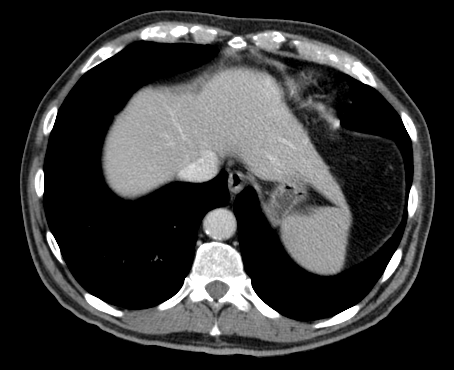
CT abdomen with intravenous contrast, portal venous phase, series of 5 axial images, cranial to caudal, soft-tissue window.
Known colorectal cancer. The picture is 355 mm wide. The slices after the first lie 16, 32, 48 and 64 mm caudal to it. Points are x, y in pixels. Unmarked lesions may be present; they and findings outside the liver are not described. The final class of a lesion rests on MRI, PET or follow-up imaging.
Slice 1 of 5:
No liver lesion is outlined on this slice. Liver attenuation is about 105 HU.
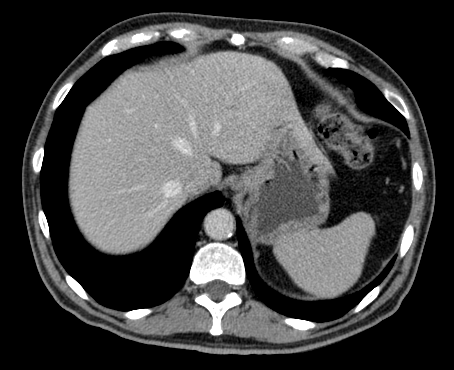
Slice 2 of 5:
No focal liver lesion is marked on this slice. The liver measures about 95 HU.
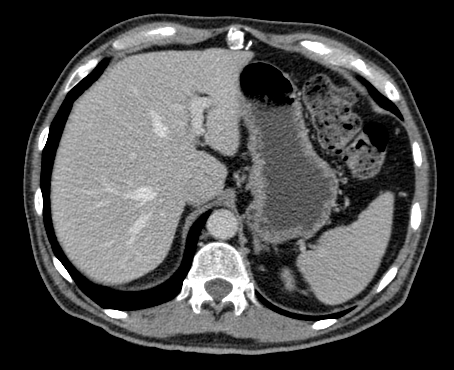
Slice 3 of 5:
No focal liver lesion is marked on this slice. Liver attenuation is about 100 HU.
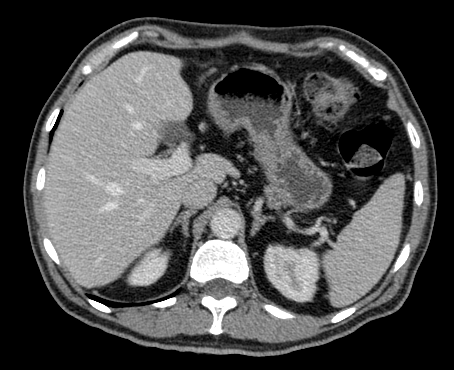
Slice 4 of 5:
No focal lesion was marked in the liver shown. Liver attenuation is about 100 HU.
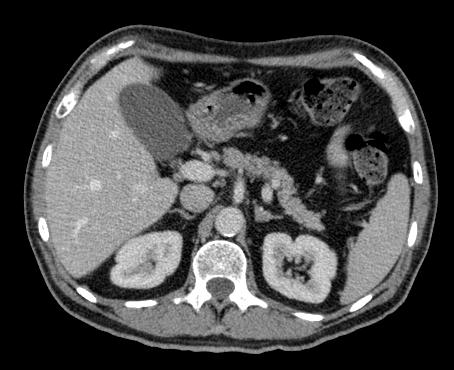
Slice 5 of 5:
No liver lesion is outlined on this slice. The liver measures about 100 HU.
Summary: No focal liver lesion is marked in this scan.